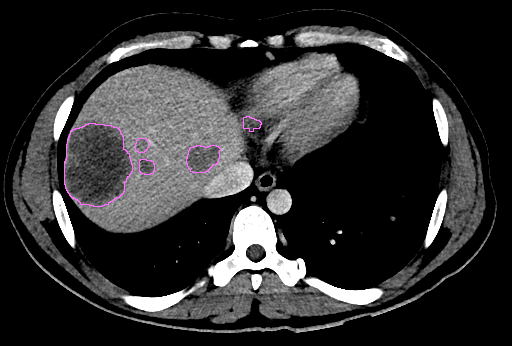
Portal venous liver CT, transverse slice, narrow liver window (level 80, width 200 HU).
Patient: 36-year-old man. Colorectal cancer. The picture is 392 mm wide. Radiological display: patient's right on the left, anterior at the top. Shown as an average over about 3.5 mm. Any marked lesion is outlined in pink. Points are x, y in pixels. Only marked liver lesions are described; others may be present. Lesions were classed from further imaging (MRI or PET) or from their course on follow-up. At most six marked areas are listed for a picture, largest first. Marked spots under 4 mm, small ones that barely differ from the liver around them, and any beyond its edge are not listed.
{"findings": "At least five marked liver lesions are seen on this slice. (1) Round heterogeneous lesion, 64 by 56 mm, in the right lobe, extending to the liver capsule, at (96, 168). (2) Hypoattenuating focal lesion, 28 by 21 mm, about 55 HU, in the liver, at (200, 159). (3) Oval hypoattenuating lesion, 14 by 8 mm, about 45 HU, in the liver, with the slice passing through its superior margin, at (248, 122). (4) 10 by 9 mm hypoattenuating lesion in the right lobe, about 45 HU, at (147, 167). (5) Hypoattenuating lesion, 9 by 7 mm, in the right lobe, with the slice passing through its superior margin, at (142, 144).", "appearance": "Most of lesion 1 measures between 20 and 45 HU, relative to about 85 HU in the background liver.", "impression": "Multiple liver lesions, up to 64 mm here.", "outcome": "On further imaging or long-term follow-up, all of them proved malignant."}